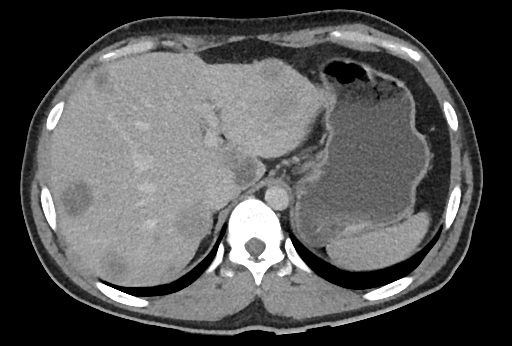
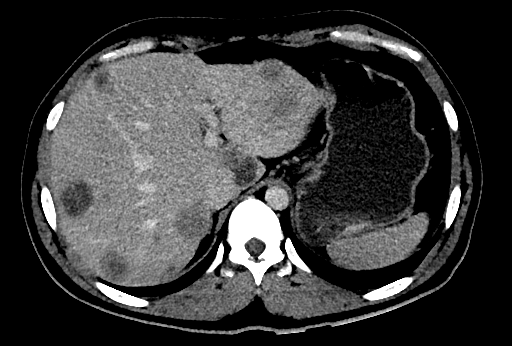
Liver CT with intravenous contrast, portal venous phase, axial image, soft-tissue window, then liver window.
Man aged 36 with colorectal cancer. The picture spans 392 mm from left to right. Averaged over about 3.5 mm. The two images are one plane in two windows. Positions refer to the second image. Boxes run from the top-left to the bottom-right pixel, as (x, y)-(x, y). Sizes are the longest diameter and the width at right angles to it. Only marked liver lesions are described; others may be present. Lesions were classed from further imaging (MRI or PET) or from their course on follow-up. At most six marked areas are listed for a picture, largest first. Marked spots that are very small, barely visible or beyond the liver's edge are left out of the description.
FINDINGS: This slice shows at least eight marked areas in the liver. Areas 2 and 3 join outside this slice. (1) Heterogeneous mass lesion, 3.4 x 2.3 cm, in the liver, within (222, 147)-(258, 185). (2) Rounded hypoattenuating lesion, 2.6 x 2.4 cm, about 30 HU, in the right lobe, within (63, 182)-(93, 214). (3) Rounded hypoattenuating focal lesion, 2.6 x 2.2 cm, about 55 HU, in the right liver lobe, posteriorly, subcapsular, within (100, 251)-(129, 282). (4) Rounded hypoattenuating focal lesion, 2.4 x 2.0 cm, about 60 HU, in the liver, within (177, 210)-(206, 237). (5) 1.8 x 1.4 cm hypoattenuating lesion in the right liver lobe, anteriorly, about 45 HU, within (93, 72)-(111, 91). (6) Oval hypoattenuating lesion, 1.3 x 0.8 cm, about 55 HU, in the left liver lobe, within (263, 67)-(278, 78). Area 1 measures mostly 25 to 55 HU, relative to about 90 HU in the background liver.
IMPRESSION: Multiple liver lesions in both lobes, up to 3.4 cm here.
Outcome: MRI, PET or follow-up imaging showed all of them to be malignant.